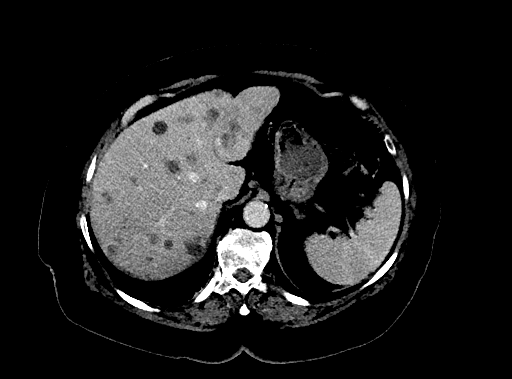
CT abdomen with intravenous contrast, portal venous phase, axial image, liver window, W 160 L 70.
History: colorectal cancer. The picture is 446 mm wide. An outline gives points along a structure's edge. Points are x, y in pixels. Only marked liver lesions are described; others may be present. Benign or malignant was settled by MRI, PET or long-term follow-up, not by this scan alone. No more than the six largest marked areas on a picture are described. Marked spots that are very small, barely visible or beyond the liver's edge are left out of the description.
Liver: This slice shows at least 11 marked areas in the liver. Areas 2 and 3 are parts of one outlined lesion. (1) Round markedly hypoattenuating lesion, 18 by 16 mm, in the liver, subcapsular, outline 197,238 199,238 200,243 205,248 205,252 202,256 197,259 194,259 187,253 186,243 193,241. (2) 22 by 11 mm irregular hypoattenuating lesion in the left hepatic lobe, outline 231,121 237,122 241,128 237,132 232,132 230,140 227,143 224,143 222,139 222,135 224,133 230,132 228,123. (3) Rounded hypoattenuating lesion, 14 by 13 mm, in the left liver lobe, outline 210,109 219,110 221,119 219,121 210,123 206,119 208,110. (4) 14 by 13 mm round hypoattenuating focal lesion in the liver, outline 155,122 164,122 167,125 167,131 161,135 155,134 153,132 153,126. (5) 14 by 12 mm round hypoattenuating lesion in the liver, outline 171,160 177,162 179,167 179,170 174,174 169,173 165,167 165,162. (6) 8 mm hypoattenuating lesion in the right hepatic lobe, outline 167,240 170,240 173,244 170,248 167,248 164,245 165,241. Area 1 measures about 20 HU relative to about 70 HU in the adjacent liver.
Impression: Multiple liver lesions in both lobes, up to 22 mm here. All are hypoattenuating to the liver.
Final class: Areas 1, 2, 3, 5 and 6 were malignant; area 4 was benign.